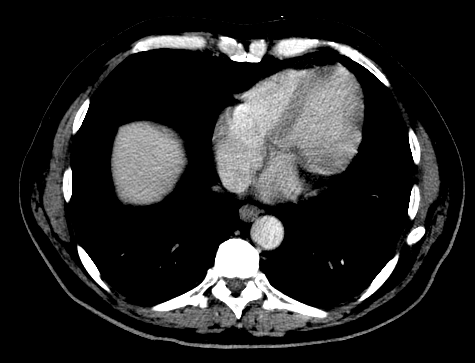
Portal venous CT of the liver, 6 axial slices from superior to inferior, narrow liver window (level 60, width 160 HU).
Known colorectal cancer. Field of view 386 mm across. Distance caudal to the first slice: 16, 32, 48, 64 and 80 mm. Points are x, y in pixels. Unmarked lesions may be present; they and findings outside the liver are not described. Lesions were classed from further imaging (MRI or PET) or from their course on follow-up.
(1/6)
No liver lesion was outlined on this slice.
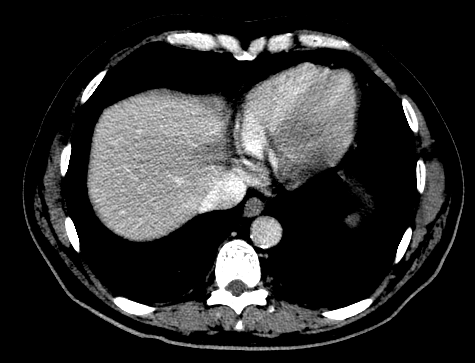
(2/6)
No focal lesion was marked in the liver shown.
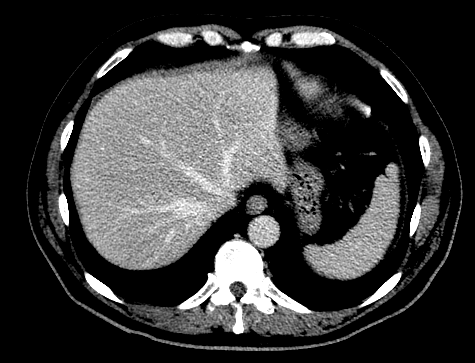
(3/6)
No focal lesion was marked in the liver shown.
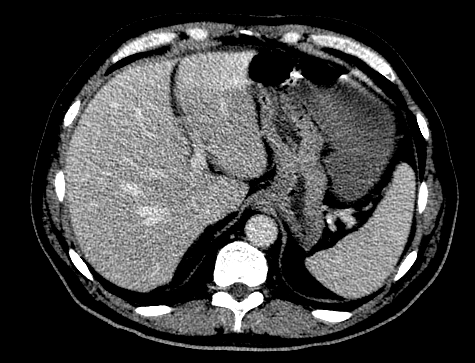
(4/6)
No liver lesion is outlined on this slice.
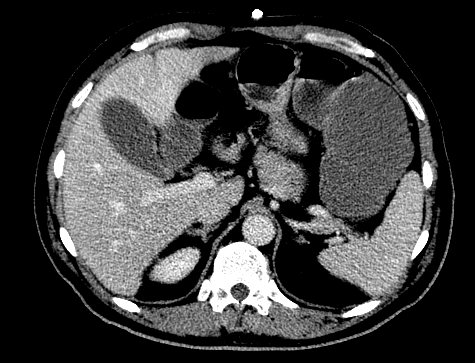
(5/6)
No liver lesion was outlined on this slice.
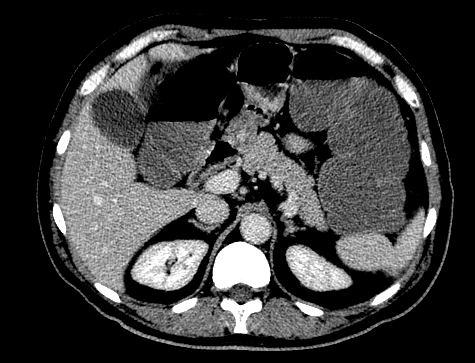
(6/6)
No focal lesion was marked in the liver shown.
Conclusion: No focal liver lesion, benign or malignant, was marked in this scan.